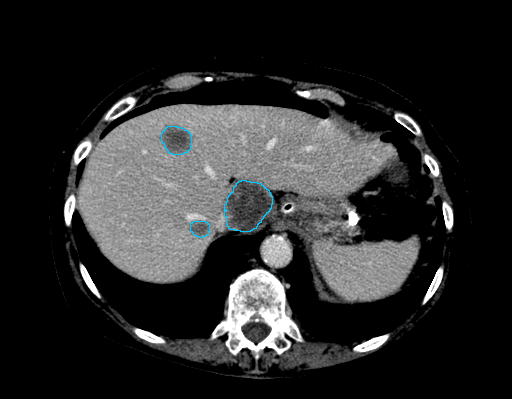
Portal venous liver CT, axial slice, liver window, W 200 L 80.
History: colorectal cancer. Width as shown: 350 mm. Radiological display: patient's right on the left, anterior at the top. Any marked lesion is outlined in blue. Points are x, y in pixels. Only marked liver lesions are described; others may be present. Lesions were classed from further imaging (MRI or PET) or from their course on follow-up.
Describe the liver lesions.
Three marked liver lesions are seen on this slice.
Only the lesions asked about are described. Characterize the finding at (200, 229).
Hypoattenuating lesion in the liver, about 13 by 10 mm. Its attenuation is about 55 HU; the background liver is about 95 HU. It proved to be malignant.
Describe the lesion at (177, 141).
Hypoattenuating lesion in the liver, about 21 by 18 mm. Its attenuation is about 50 HU; the background liver is about 100 HU. It was classed as malignant.
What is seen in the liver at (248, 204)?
Hypoattenuating mass in the liver, about 37 by 31 mm. It has about 55 HU lower attenuation than the background liver (35 versus 90 HU). It proved to be malignant.